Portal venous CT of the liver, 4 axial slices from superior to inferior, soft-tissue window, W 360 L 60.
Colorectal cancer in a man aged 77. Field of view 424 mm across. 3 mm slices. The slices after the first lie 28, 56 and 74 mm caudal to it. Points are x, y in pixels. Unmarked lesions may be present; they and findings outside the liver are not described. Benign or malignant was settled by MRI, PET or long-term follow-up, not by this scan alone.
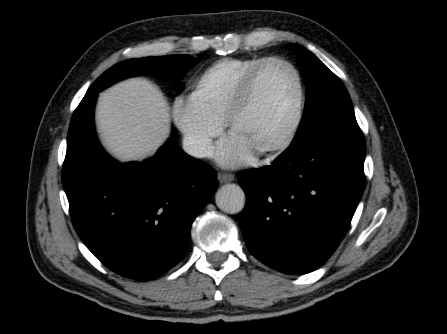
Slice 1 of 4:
No focal lesion was marked in the liver shown.
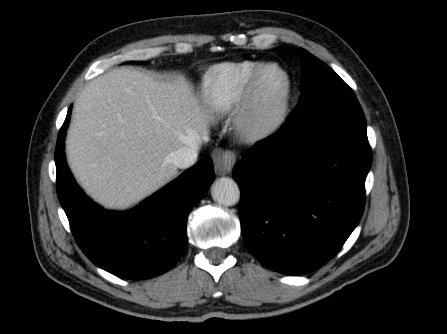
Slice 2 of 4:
No focal liver lesion is marked on this slice.
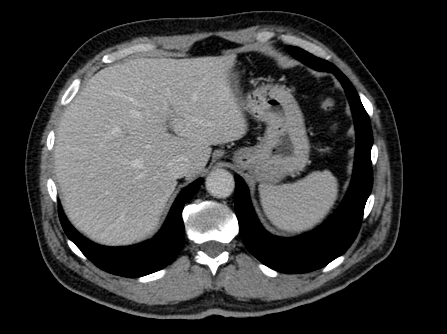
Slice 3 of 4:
No focal lesion was marked in the liver shown.
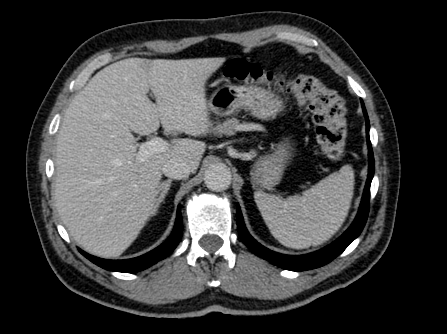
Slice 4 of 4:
Rounded hypoattenuating lesion in the liver, subcapsular, about 11 x 10 mm. It measures about 80 HU relative to about 105 HU in the background liver. It lies at (145, 64).
Impression: The scan shows one marked liver lesion. Over all its slices, it spans 14 mm transverse, 14 mm anteroposterior and 10 mm craniocaudal, volume about 0.72 mL.
Outcome: It proved benign.